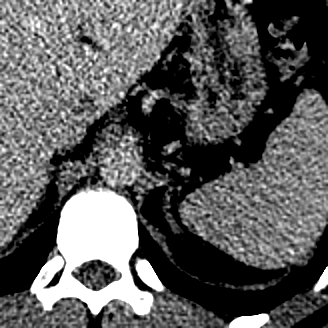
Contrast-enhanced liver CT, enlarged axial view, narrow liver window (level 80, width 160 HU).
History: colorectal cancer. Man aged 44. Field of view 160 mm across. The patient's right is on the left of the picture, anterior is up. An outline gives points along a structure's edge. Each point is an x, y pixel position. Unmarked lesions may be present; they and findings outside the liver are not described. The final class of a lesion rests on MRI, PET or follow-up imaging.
{"findings": "There is a hypoattenuating lesion in the liver, measuring about 16 x 14 mm.", "appearance": "It has about 30 HU lower attenuation than the background liver (55 versus 85 HU).", "position": "Its edge follows 82,90 95,92 95,97 99,102 99,113 97,115 90,115 89,117 68,115 70,102.", "impression": "Hypoattenuating lesion in the liver, up to 16 mm here.", "outcome": "It was classed as malignant on MRI, PET or follow-up."}